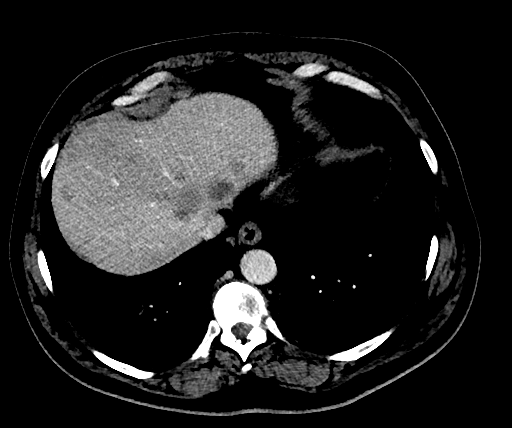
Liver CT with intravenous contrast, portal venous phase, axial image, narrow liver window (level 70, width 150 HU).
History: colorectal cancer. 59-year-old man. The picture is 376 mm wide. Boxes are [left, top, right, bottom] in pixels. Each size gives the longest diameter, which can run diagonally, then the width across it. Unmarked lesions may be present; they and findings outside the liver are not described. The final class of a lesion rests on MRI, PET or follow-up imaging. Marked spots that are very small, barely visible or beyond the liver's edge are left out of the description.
FINDINGS: At least four marked liver lesions are seen on this slice. (1) 35 x 27 mm mildly hypoattenuating lesion in the liver, within [158, 185, 204, 220]. (2) 20 x 14 mm ovoid hypoattenuating focal lesion in the liver, about 45 HU, within [209, 179, 232, 201]. (3) Mildly hypoattenuating lesion, 11 x 9 mm, about 65 HU, in the left hepatic lobe, within [233, 160, 244, 174]. (4) Mildly hypoattenuating focal lesion, 10 x 7 mm, about 65 HU, in the right liver lobe, within [63, 189, 75, 201]. Lesion 1's attenuation is about 65 HU; the background liver is about 85 HU.
Impression: Multiple liver lesions in both lobes, up to 35 mm here. All are hypoattenuating to the liver.
Outcome: On further imaging or long-term follow-up, all of them proved malignant.